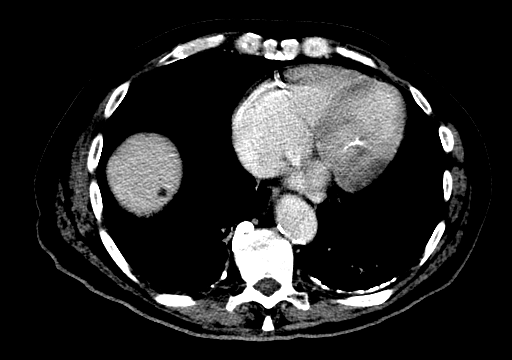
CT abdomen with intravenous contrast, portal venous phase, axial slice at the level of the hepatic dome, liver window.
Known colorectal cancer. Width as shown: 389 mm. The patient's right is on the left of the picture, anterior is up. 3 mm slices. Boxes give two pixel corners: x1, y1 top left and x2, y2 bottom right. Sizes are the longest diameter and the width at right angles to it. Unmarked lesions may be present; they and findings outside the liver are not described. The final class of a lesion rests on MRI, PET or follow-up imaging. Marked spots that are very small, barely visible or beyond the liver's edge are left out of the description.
FINDINGS: Hypoattenuating lesion in the right liver lobe, near the hepatic dome, about 0.7 cm. It is too small to characterize. Position: x1=158 y1=189 x2=167 y2=196.
Summary: Hypoattenuating lesion in the right liver lobe, up to 0.7 cm here.
Outcome: On further imaging or long-term follow-up, it proved benign.